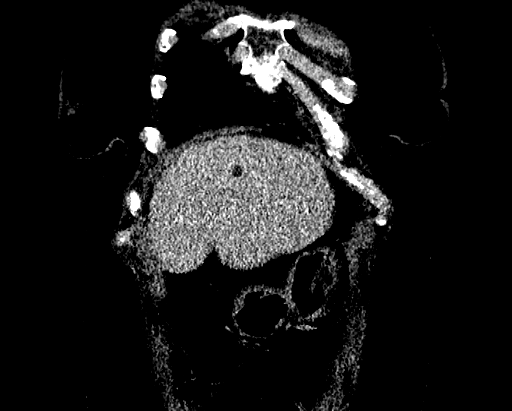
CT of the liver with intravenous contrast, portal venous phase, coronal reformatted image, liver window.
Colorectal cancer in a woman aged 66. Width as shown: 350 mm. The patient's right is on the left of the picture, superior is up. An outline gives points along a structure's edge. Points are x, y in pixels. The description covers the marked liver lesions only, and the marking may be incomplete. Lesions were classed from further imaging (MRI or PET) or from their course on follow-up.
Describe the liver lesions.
Hypoattenuating lesion in the left lobe, about 8 mm.
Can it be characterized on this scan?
It is under 1 cm, too small to characterize on CT.
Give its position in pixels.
Its outline runs through 236,164 242,165 242,173 232,173 232,171 235,169 234,165.
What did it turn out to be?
MRI, PET or follow-up imaging showed it to be benign.